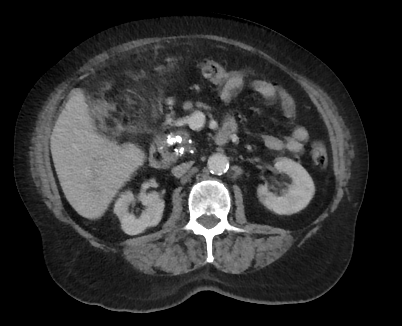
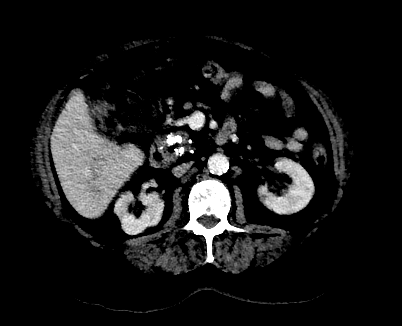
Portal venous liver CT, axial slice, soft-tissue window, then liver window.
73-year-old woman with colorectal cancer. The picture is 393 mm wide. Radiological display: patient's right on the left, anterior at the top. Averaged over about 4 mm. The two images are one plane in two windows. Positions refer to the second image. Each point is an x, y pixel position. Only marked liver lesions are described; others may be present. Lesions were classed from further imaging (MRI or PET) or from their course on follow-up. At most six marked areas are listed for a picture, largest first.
Description: Two focal liver lesions are marked on this slice. (1) Rounded mildly hypoattenuating lesion, 12 x 11 mm, in the right liver lobe, with the slice passing through its superior margin, at (94, 169). (2) 12 x 8 mm ovoid hypoattenuating lesion in the right liver lobe, at (96, 190). Lesion 1 measures about 65 HU relative to about 80 HU in the background liver.
Impression: Two liver lesions in the right lobe, the larger 12 mm on this slice.
Outcome: MRI, PET or follow-up imaging showed both to be benign.